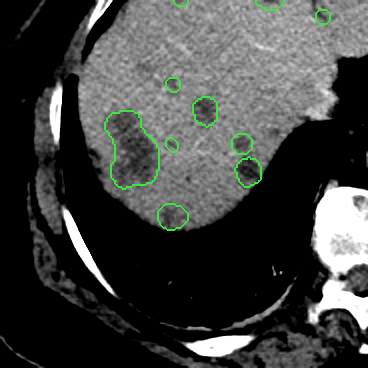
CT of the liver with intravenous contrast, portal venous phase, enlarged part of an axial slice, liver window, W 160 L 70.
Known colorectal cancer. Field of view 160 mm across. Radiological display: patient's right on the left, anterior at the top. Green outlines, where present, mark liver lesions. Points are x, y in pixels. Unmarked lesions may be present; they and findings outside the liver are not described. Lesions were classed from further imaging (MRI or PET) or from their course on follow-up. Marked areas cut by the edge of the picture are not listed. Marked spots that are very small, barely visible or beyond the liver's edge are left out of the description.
Liver: This slice shows at least five marked liver lesions. (1) 3.4 x 2.4 cm hypoattenuating lesion in the right hepatic lobe, at (136, 162). (2) Markedly hypoattenuating lesion, 1.2 x 1.0 cm, about 15 HU, in the right lobe, subcapsular, at (248, 170). (3) Rounded hypoattenuating lesion, 1.2 x 1.0 cm, about 35 HU, in the right hepatic lobe, at (205, 109). (4) Hypoattenuating lesion, 1.0 x 0.8 cm, in the right lobe, at (170, 216). (5) Hypoattenuating lesion, 0.6 cm, in the right hepatic lobe, at (241, 143). Lesion 5 is too small to characterize on this CT alone. Lesion 1's attenuation is about 35 HU; the background liver is about 75 HU.
Summary: Multiple liver lesions in the right lobe, up to 3.4 cm here. All are hypoattenuating to the liver.
Final classification: All of them proved malignant.